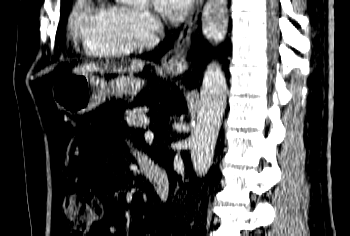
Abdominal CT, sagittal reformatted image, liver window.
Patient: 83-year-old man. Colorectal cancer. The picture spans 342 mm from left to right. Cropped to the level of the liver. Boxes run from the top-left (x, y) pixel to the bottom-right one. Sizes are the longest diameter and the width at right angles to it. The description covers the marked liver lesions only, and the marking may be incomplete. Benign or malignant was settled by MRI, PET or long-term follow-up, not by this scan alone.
{"findings": "A markedly hypoattenuating lesion is seen in the left hepatic lobe, subcapsular; it measures about 3.8 x 1.2 cm on this plane.", "appearance": "Its attenuation is about 10 HU; the adjacent liver is about 60 HU.", "position": "(95, 61) to (133, 71).", "impression": "Markedly hypoattenuating lesion of 3.8 cm in the left hepatic lobe.", "outcome": "Benign."}